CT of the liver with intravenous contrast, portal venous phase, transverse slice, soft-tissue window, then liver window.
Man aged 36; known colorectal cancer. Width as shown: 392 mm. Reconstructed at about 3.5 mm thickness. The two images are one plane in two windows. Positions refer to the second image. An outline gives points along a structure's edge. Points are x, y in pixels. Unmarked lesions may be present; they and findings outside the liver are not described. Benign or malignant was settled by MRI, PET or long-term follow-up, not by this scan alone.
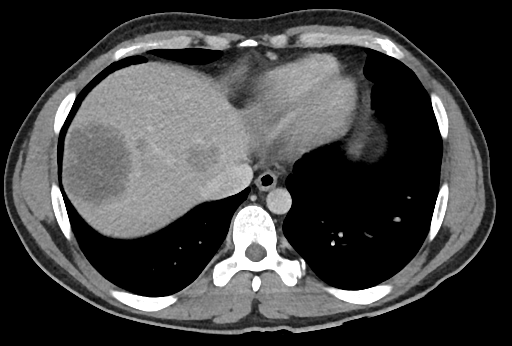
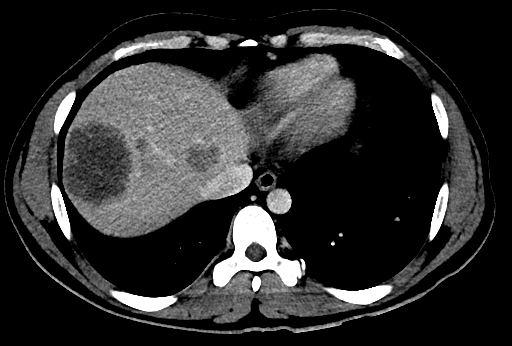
{"findings": "Four marked liver lesions are seen on this slice. (1) 6.7 x 6.0 cm rounded hypoattenuating lesion in the right lobe, extending to the liver capsule, outline 89,123 108,125 118,129 122,135 122,149 128,152 130,157 128,180 124,183 125,189 122,196 112,203 98,206 71,196 66,189 63,177 69,131. (2) Oval hypoattenuating mass lesion, 3.5 x 2.4 cm, in the liver, with the slice passing through its superior margin, outline 252,105 260,106 263,112 270,117 271,123 275,126 278,132 275,142 269,146 262,148 259,147 244,133 241,125 241,114 246,110 247,107. (3) Hypoattenuating lesion, 2.3 x 1.8 cm, in the liver, outline 191,148 195,148 204,152 214,150 214,162 205,171 195,170 187,162 189,151. (4) Hypoattenuating lesion, 1.0 x 0.7 cm, in the right liver lobe, outline 140,140 145,143 145,150 143,152 140,152 137,149 137,144.", "appearance": "Lesion 1's attenuation is about 30 HU; the background liver is about 85 HU.", "impression": "Multiple liver lesions, up to 6.7 cm here. All are hypoattenuating to the liver.", "outcome": "On further imaging or long-term follow-up, all of them proved malignant."}